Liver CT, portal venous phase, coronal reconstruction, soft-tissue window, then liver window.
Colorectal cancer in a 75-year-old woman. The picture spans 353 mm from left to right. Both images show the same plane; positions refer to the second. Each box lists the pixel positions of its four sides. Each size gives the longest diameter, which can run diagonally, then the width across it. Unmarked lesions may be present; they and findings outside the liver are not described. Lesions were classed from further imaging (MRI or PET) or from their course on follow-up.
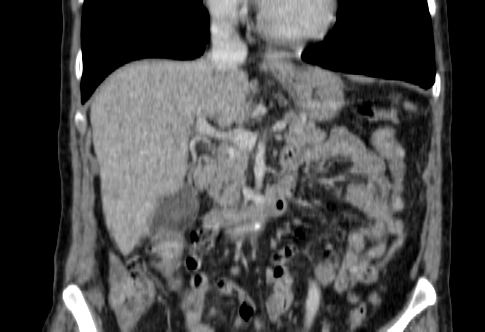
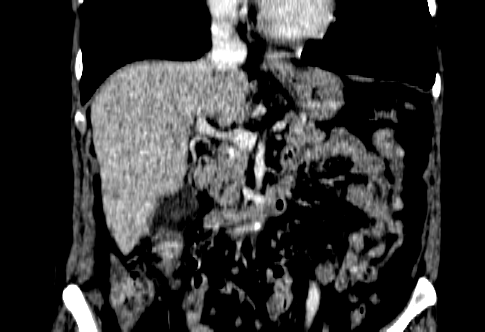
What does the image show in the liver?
There is a mildly hypoattenuating focal lesion in the right lobe, measuring about 1.4 x 1.2 cm.
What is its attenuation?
Its attenuation is about 90 HU; the background liver is about 105 HU.
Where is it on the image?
Its bounding box is left=106, top=181, right=122, bottom=199.
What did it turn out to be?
On further imaging or long-term follow-up, it proved malignant.